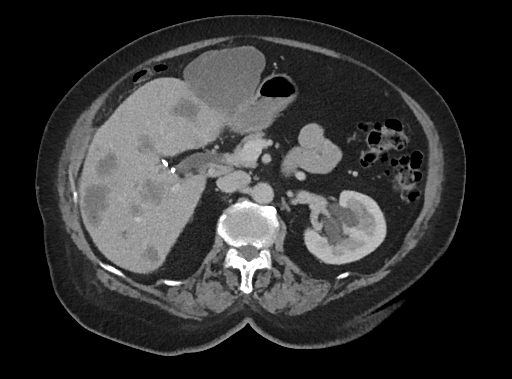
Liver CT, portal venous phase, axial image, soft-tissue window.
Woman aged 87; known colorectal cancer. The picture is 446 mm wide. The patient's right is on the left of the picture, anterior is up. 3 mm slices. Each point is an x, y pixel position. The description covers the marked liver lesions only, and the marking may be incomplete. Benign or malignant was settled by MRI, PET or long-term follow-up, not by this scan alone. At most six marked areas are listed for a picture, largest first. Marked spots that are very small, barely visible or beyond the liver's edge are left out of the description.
Liver: At least nine marked areas are seen in the liver on this slice. Some of them join outside this slice. (1) Markedly hypoattenuating focal lesion, 71 by 57 mm, mainly in the left lobe, extending to the liver capsule, at (225, 79). (2) 38 by 24 mm hypoattenuating lesion in the right hepatic lobe, about 30 HU, at (96, 199). (3) 29 by 22 mm hypoattenuating lesion in the liver, about 35 HU, at (189, 109). (4) Rounded hypoattenuating focal lesion, 22 by 21 mm, about 50 HU, in the right liver lobe, at (152, 191). (5) Hypoattenuating lesion, 25 by 19 mm, about 35 HU, in the right liver lobe, at (107, 167). (6) Hypoattenuating lesion, 17 by 14 mm, about 35 HU, in the right hepatic lobe, at (151, 254). Area 1 has about 65 HU lower attenuation than the background liver (15 versus 80 HU).
IMPRESSION: Multiple liver lesions, up to 71 mm here. All are hypoattenuating to the liver.
Result of further work-up: All of them proved malignant.